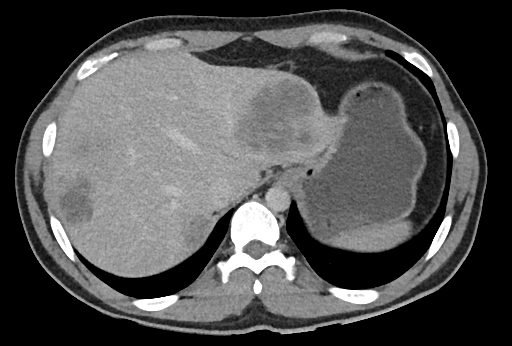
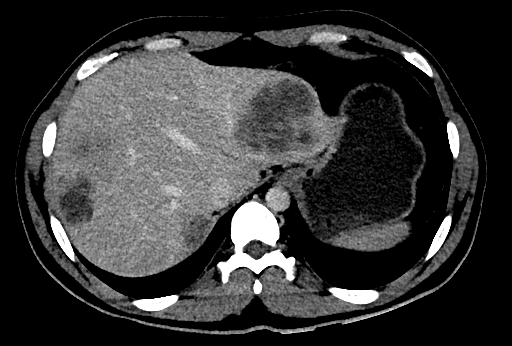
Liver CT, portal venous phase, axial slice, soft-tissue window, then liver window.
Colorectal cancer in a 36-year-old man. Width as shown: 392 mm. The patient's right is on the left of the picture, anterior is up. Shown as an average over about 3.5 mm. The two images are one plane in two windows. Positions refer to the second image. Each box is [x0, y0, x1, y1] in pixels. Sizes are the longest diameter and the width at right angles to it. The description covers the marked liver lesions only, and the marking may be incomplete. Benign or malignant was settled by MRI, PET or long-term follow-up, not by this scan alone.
Four marked areas are seen in the liver on this slice. Areas 2 and 4 are parts of one outlined lesion. (1) Hypoattenuating mass lesion, 68 x 55 mm, in the liver, within [236, 78, 316, 156]. (2) Heterogeneous lesion, 41 x 34 mm, mostly 20 to 55 HU, in the right hepatic lobe, within [57, 173, 93, 224]. (3) 26 x 25 mm round heterogeneous lesion in the liver, subcapsular, mostly 40 to 65 HU, within [181, 215, 210, 246]. (4) Oval hypoattenuating focal lesion, 16 x 12 mm, about 40 HU, in the right lobe, within [74, 141, 94, 157]. Area 1 has about 45 HU lower attenuation than the background liver (40 versus 85 HU). All of them proved malignant.